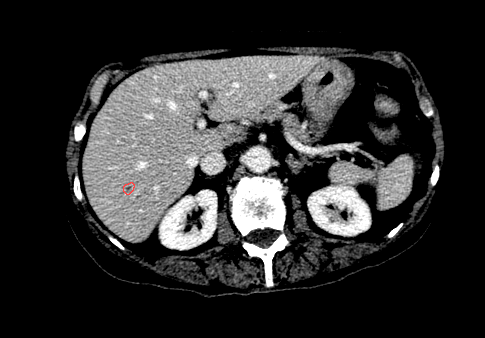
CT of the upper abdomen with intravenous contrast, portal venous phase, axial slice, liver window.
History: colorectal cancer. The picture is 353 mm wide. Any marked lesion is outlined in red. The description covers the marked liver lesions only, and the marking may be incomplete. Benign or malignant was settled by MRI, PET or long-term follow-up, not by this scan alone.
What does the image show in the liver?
This slice shows a hypoattenuating lesion of about 6 by 3 mm in the right lobe.
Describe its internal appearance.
It is too small to characterize.
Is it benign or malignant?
On further imaging or long-term follow-up, it proved benign.